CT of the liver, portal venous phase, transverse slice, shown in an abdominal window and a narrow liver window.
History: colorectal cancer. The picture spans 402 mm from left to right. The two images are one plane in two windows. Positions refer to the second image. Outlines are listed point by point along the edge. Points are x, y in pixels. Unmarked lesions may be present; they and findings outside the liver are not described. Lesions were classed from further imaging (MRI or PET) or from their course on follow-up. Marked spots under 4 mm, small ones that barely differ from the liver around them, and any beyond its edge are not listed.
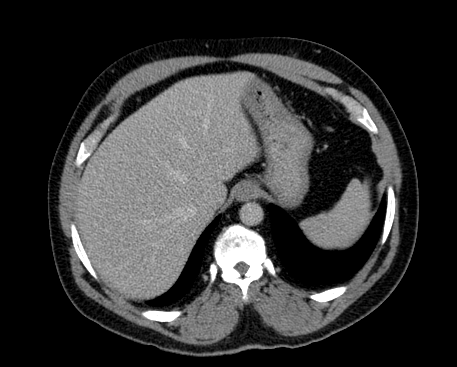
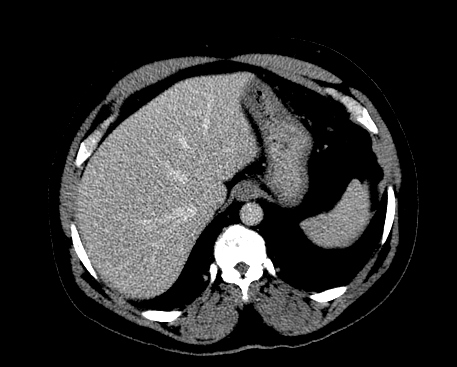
Description: No liver lesion is outlined on this slice.